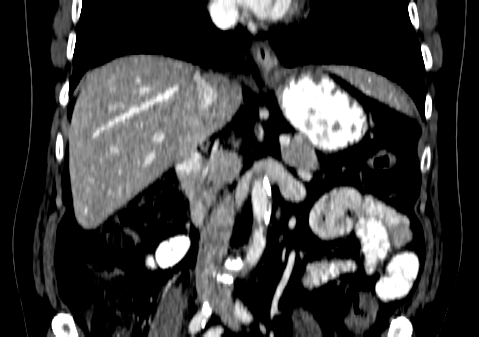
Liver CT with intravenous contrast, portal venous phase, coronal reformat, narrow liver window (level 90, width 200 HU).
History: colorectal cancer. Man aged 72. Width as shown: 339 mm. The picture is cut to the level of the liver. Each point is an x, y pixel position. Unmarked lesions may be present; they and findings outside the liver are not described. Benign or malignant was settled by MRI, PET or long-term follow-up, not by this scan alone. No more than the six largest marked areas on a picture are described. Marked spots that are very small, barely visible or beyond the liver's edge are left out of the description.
- Findings: No liver lesion was outlined on this plane. The liver measures about 95 HU.